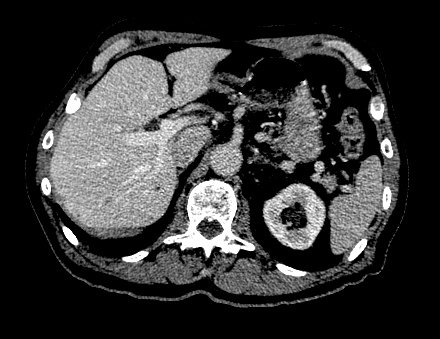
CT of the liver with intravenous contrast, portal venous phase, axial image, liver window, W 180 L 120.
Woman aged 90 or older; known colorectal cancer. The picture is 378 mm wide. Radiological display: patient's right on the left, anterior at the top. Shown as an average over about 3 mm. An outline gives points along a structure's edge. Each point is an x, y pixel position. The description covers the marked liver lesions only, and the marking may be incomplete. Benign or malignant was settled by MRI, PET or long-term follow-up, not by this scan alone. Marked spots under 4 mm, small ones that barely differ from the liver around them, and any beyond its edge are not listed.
Liver: There is a hypoattenuating lesion in the right lobe, measuring about 0.5 cm. It is too small to characterize on this CT alone. Its edge follows 155,186 156,187 158,186 160,188 155,190.
Conclusion: Hypoattenuating lesion in the right lobe, 0.5 cm on this slice.
Outcome: MRI, PET or follow-up imaging showed it to be benign.